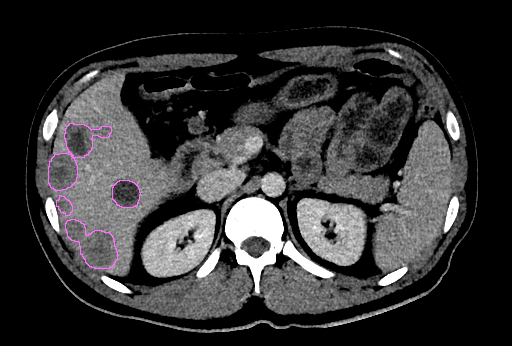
Abdominal CT with intravenous contrast, portal venous phase, axial image, liver window, W 200 L 80.
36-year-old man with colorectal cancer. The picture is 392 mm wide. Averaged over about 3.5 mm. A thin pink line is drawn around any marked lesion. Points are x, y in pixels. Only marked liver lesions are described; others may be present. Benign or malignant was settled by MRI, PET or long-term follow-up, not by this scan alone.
- Findings: This slice shows six marked areas in the liver. Some of them are parts of one outlined lesion. (1) Hypoattenuating lesion, 48 x 28 mm, in the right liver lobe, posteriorly, at (98, 249). (2) 29 x 24 mm hypoattenuating focal lesion in the right lobe, at (63, 171). (3) 27 x 22 mm heterogeneous lesion in the right liver lobe, mostly 25 to 55 HU, at (78, 137). (4) Rounded hypoattenuating lesion, 22 x 20 mm, in the right lobe, at (126, 194). (5) Ovoid hypoattenuating lesion, 15 x 9 mm, in the right liver lobe, at (64, 205). (6) Mildly hypoattenuating lesion, 13 x 6 mm, in the right liver lobe, at (104, 132).
- Appearance: Area 1 measures about 60 HU relative to about 85 HU in the background liver.
- Impression: Multiple liver lesions in the right lobe, up to 48 mm here.
- Outcome: All of them were malignant.